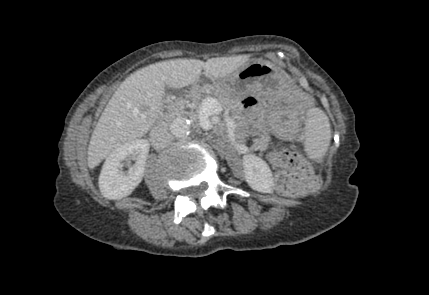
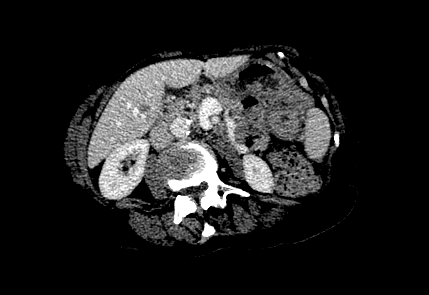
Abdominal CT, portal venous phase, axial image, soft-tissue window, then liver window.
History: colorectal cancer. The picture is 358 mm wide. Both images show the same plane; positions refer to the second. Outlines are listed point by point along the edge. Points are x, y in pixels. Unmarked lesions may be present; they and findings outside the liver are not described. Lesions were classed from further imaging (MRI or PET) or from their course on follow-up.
Rounded hypoattenuating focal lesion in the liver, about 10 x 9 mm. It has about 35 HU lower attenuation than the background liver (70 versus 105 HU). Outline: 143,102 148,104 150,108 149,111 147,112 139,111 138,108 140,104. MRI, PET or follow-up imaging showed it to be malignant.